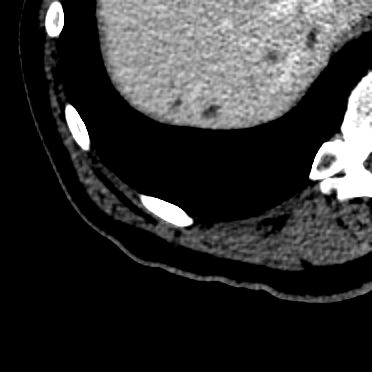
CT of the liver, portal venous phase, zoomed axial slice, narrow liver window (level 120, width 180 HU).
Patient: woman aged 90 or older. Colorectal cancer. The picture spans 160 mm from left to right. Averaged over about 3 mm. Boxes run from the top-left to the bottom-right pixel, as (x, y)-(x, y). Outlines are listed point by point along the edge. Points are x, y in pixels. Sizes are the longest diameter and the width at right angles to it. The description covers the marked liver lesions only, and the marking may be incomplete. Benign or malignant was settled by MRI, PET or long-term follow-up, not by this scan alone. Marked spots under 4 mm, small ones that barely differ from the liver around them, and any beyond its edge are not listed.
Description: This slice shows at least three marked liver lesions. (1) 10 by 8 mm hypoattenuating lesion in the right hepatic lobe, outline (212, 104) (223, 108) (221, 119) (215, 123) (206, 121) (202, 115) (204, 108) (209, 108). (2) 8 by 5 mm hypoattenuating focal lesion in the liver, outline (310, 30) (317, 30) (317, 43) (313, 47) (310, 47) (306, 41). (3) 5 mm hypoattenuating lesion in the right lobe, with the slice passing through its inferior margin, within (266, 52)-(275, 61).
Summary: Multiple liver lesions, up to 10 mm here. All are hypoattenuating to the liver.
Result of further work-up: All of them were benign.